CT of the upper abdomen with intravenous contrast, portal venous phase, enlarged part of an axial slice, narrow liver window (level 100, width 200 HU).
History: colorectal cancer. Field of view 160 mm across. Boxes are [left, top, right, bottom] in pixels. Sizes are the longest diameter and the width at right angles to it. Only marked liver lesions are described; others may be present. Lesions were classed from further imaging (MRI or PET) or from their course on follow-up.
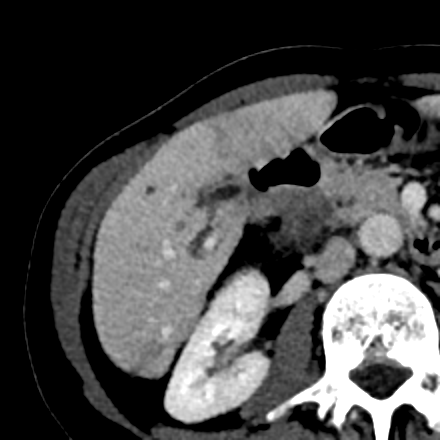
FINDINGS: This slice shows two marked liver lesions. (1) Hypoattenuating lesion, 21 x 16 mm, in the liver, subcapsular, with the slice passing through its inferior margin, within [278, 192, 325, 243]. (2) Hypoattenuating focal lesion, 5 mm, in the right lobe, within [144, 184, 155, 195]. Lesion 2 is too small to characterize. Lesion 1 has about 35 HU lower attenuation than the adjacent liver (60 versus 95 HU).
Impression: Two liver lesions, the larger 21 mm on this slice.
Final classification: Lesion 1 was malignant; lesion 2 was benign.